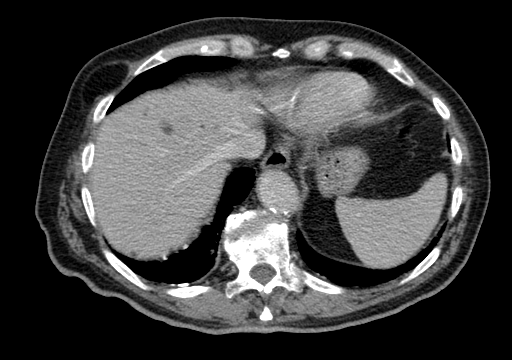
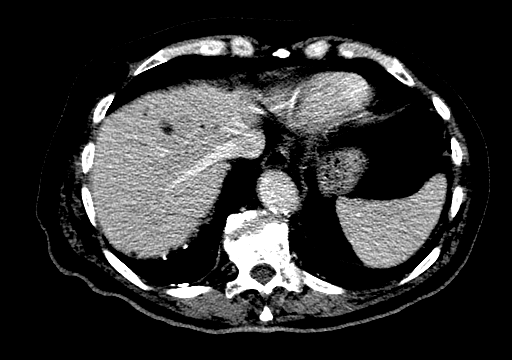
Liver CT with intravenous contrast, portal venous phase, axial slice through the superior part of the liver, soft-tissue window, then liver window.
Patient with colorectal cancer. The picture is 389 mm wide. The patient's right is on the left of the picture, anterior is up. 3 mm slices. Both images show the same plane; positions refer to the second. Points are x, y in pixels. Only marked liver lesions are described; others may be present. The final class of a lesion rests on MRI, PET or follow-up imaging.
Findings: Four focal liver lesions are marked on this slice. (1) Markedly hypoattenuating lesion, 12 by 9 mm, in the right hepatic lobe, at (167, 130). (2) 6 mm hypoattenuating lesion in the right hepatic lobe, posteriorly, subcapsular, at (133, 254). (3) 5 mm hypoattenuating lesion in the right hepatic lobe, anteriorly, at (144, 114). (4) 4 mm hypoattenuating lesion in the liver, at (201, 126). Lesions 2, 3 and 4 are too small to characterize. Lesion 1 measures about 10 HU relative to about 85 HU in the background liver. Its margin is well defined.
Conclusion: Multiple liver lesions, up to 12 mm here. All are hypoattenuating to the liver.
Final classification: All of them were benign.